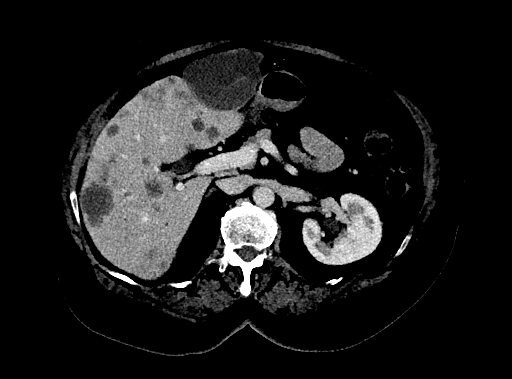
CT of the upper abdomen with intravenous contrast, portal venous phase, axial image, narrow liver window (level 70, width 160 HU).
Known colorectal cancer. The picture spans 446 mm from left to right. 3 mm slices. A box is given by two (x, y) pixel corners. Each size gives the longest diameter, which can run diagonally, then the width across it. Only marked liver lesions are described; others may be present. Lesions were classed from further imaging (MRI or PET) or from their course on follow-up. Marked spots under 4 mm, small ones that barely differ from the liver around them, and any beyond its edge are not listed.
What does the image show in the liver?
This slice shows many marked lesions scattered through the liver.
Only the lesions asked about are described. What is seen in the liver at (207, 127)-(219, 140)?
Round hypoattenuating lesion in the liver, about 1.2 x 1.1 cm. Its attenuation is about 40 HU; the background liver is about 80 HU. It was classed as malignant.
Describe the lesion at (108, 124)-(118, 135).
Hypoattenuating focal lesion in the right liver lobe, about 1.1 x 0.9 cm. It measures about 35 HU relative to about 85 HU in the background liver. It proved to be malignant.
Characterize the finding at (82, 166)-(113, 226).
Hypoattenuating mass in the right liver lobe, about 5.6 x 3.0 cm. It measures about 30 HU relative to about 80 HU in the background liver. It was classed as malignant.